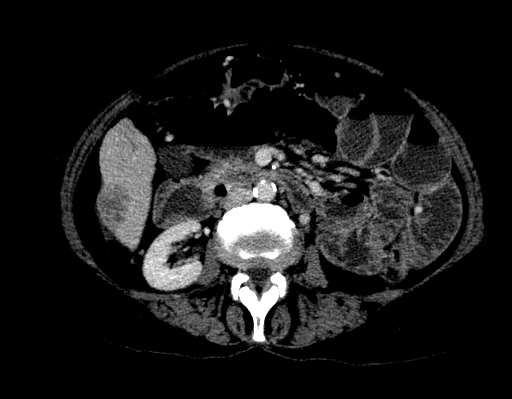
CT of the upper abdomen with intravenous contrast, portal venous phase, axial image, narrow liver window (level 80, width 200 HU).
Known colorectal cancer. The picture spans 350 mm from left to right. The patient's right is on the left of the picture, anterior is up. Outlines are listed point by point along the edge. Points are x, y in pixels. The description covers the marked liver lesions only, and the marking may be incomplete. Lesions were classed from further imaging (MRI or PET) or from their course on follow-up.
Liver: There is a hypoattenuating lesion in the right hepatic lobe, measuring about 2.3 x 1.8 cm. This slice passes through the inferior margin of the lesion. Its attenuation is about 55 HU; the background liver is about 95 HU. Its outline runs through 113,190 119,190 126,196 126,210 123,214 123,218 119,222 111,223 106,220 103,210 101,209 101,197 109,194.
Impression: Hypoattenuating lesion in the right hepatic lobe, up to 2.3 cm here.
Final classification: Malignant lesion.